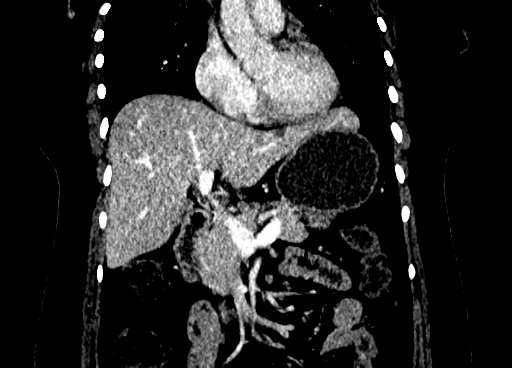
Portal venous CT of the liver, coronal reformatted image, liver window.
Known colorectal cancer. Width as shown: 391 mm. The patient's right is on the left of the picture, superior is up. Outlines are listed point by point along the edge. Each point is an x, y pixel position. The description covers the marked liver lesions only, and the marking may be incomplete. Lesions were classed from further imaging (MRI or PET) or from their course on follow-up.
Hypoattenuating lesion in the liver, about 9 x 7 mm. It is too small to characterize. Its outline runs through 278,127 283,127 284,129 284,133 280,134 279,136 275,134 275,130. On further imaging or long-term follow-up, it proved benign.